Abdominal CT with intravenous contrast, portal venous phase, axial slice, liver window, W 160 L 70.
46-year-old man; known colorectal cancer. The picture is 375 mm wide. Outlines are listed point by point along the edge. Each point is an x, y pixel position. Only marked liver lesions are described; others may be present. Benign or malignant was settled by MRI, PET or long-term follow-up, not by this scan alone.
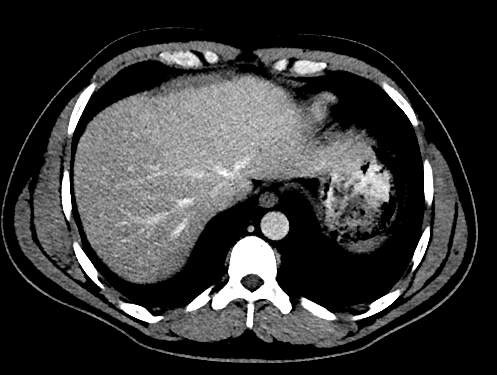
This slice shows a mildly hypoattenuating lesion of about 6 x 4 mm in the left lobe. It is too small to characterize. Its edge follows 260,145 260,152 258,152 257,148. On further imaging or long-term follow-up, it proved benign.